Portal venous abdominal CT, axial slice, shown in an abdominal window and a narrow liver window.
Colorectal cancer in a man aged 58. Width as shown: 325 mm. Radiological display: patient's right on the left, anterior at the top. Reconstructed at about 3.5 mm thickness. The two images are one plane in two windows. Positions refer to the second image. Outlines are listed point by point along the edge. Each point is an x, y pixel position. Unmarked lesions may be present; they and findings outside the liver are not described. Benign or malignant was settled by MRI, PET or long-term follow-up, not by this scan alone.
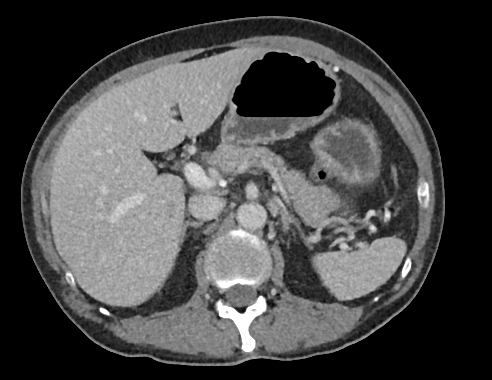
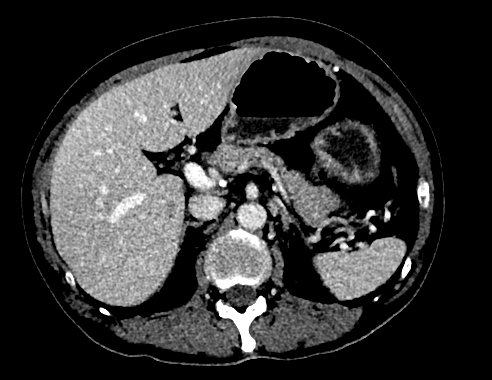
Description: Oval mildly hypoattenuating focal lesion in the right liver lobe, about 1.4 x 1.0 cm. It measures about 90 HU relative to about 105 HU in the background liver. Its outline runs through 169,202 178,204 177,212 173,219 162,219 165,204.
Impression: Oval mildly hypoattenuating focal lesion in the right liver lobe, 1.4 cm on this slice.
Final classification: It proved malignant.